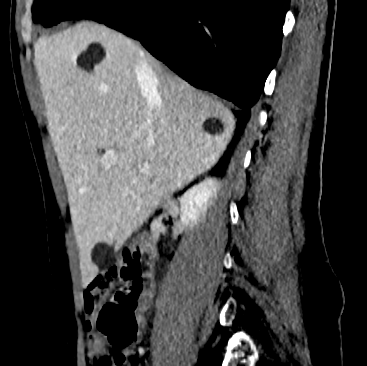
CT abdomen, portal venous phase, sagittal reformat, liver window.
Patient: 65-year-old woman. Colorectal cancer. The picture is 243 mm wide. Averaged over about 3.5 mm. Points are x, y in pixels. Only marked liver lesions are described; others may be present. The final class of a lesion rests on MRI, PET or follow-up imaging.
FINDINGS: Three focal liver lesions are marked on this plane. (1) 23 x 15 mm ovoid markedly hypoattenuating focal lesion in the liver, at (95, 53). (2) Ovoid markedly hypoattenuating lesion, 20 x 15 mm, about 10 HU, in the liver, subcapsular, at (101, 254). (3) 14 x 12 mm markedly hypoattenuating lesion in the liver, about 10 HU, at (214, 125). Lesion 1's attenuation is about 10 HU; the background liver is about 115 HU. It is well defined.
Conclusion: Multiple liver lesions, up to 23 mm here. All are hypoattenuating to the liver.
Outcome: On further imaging or long-term follow-up, all of them proved benign.